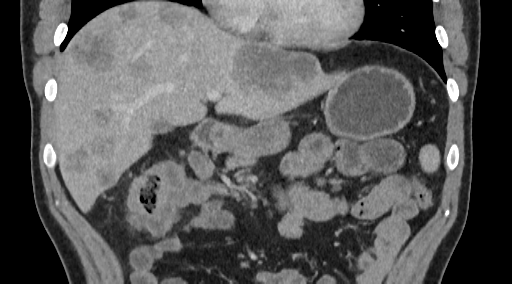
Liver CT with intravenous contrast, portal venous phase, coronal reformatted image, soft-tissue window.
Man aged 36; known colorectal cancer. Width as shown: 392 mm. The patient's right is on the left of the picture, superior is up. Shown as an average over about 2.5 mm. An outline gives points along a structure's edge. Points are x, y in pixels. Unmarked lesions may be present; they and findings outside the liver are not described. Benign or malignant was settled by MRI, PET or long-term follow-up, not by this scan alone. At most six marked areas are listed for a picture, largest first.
Liver: This plane shows nine marked areas in the liver. Some of them are parts of one outlined lesion. (1) 66 x 46 mm heterogeneous mass lesion in the liver, outline 244,39 275,42 286,50 303,50 304,52 309,52 310,55 316,58 317,73 308,81 297,82 295,87 287,90 286,93 266,93 262,88 240,87 232,74 235,66 234,56. (2) Hypoattenuating mass lesion, 35 x 33 mm, about 45 HU, in the right hepatic lobe, outline 89,31 92,34 105,33 106,31 110,33 113,41 113,48 111,50 113,59 111,65 106,67 106,70 95,70 94,66 77,62 75,56 70,51 72,44 75,42 82,42 85,34. (3) Rounded hypoattenuating lesion, 19 x 18 mm, about 65 HU, in the right hepatic lobe, outline 96,135 112,136 114,145 109,156 97,156 96,153 93,153 91,149 91,143 94,136. (4) 21 x 16 mm hypoattenuating lesion in the right lobe, about 55 HU, outline 79,146 83,146 84,149 88,150 88,156 85,157 83,160 83,164 85,165 85,171 78,171 77,168 66,167 68,164 67,157 69,152 73,152 74,150 78,149. (5) Rounded hypoattenuating lesion, 18 x 16 mm, about 60 HU, in the right hepatic lobe, outline 100,103 108,105 109,107 111,107 112,110 111,118 106,126 98,126 92,120 92,110. (6) 17 x 16 mm hypoattenuating focal lesion in the right hepatic lobe, about 60 HU, outline 139,56 144,58 149,64 149,71 143,79 136,79 129,71 129,64 132,63 133,60 135,60. Area 1 measures mostly 20 to 50 HU, relative to about 85 HU in the background liver.
Impression: Multiple liver lesions, up to 66 mm here.
Outcome: All of them were classed as malignant on MRI, PET or follow-up.